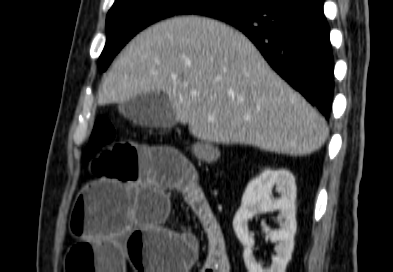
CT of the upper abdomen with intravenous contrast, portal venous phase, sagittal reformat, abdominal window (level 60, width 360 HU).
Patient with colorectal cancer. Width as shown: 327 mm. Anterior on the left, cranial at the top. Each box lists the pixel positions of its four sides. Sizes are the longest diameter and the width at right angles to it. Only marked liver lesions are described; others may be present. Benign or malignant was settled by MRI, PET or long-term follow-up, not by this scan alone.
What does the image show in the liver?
Hypoattenuating lesion in the right hepatic lobe, about 1.0 x 0.9 cm.
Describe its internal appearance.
It measures about 45 HU relative to about 75 HU in the background liver.
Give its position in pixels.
Location on the image: left=176, top=72, right=188, bottom=81.
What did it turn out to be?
Malignant lesion.